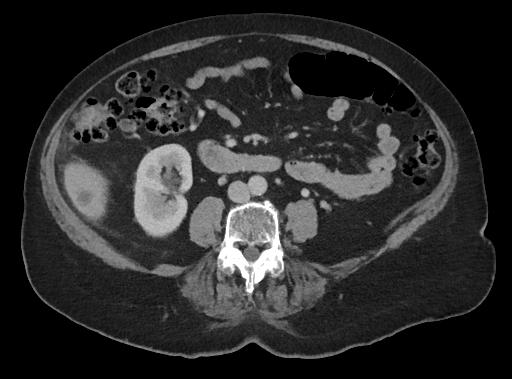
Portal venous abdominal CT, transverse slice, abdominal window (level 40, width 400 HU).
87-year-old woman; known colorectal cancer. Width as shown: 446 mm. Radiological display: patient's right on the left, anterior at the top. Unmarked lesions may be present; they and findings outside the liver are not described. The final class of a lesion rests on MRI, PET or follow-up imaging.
There is a round hypoattenuating focal lesion in the right liver lobe, measuring about 1.6 x 1.5 cm. Its attenuation is about 35 HU; the adjacent liver is about 75 HU. On further imaging or long-term follow-up, it proved malignant.